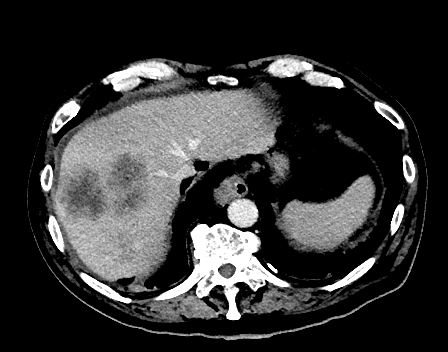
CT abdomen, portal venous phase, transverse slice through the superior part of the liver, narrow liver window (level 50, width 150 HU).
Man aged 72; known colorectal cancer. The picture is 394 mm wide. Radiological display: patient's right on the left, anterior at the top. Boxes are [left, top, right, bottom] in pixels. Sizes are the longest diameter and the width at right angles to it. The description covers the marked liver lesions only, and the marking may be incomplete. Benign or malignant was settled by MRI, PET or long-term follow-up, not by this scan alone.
Findings: One marked liver lesion is cut in three separate parts on this slice. (1) Heterogeneous lesion, 4.8 x 3.9 cm, in the right lobe, within [62, 168, 107, 220]. (2) Hypoattenuating mass lesion, 3.9 x 3.1 cm, about 40 HU, in the right liver lobe, within [107, 154, 147, 190]. (3) 3.6 x 2.4 cm oval hypoattenuating lesion in the right liver lobe, about 45 HU, within [115, 183, 148, 215]. Most of part 1 measures between 25 and 50 HU, relative to about 70 HU in the background liver.
Outcome: MRI, PET or follow-up imaging showed the lesion to be malignant.